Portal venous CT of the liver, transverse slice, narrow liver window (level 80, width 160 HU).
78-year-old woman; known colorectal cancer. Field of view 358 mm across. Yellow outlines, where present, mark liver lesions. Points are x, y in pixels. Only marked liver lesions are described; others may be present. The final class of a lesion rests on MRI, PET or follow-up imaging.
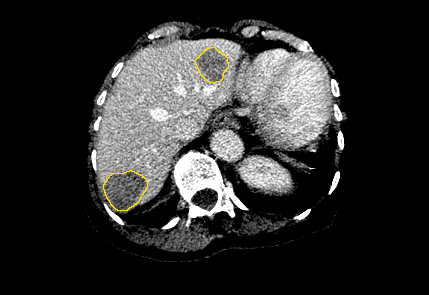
FINDINGS: Two marked liver lesions are seen on this slice. (1) Rounded hypoattenuating lesion, 36 x 32 mm, in the right hepatic lobe, at (123, 190). (2) Round hypoattenuating lesion, 29 x 26 mm, about 75 HU, in the left hepatic lobe, at (211, 63). Lesion 1's attenuation is about 60 HU; the background liver is about 100 HU.
Impression: Two liver lesions, one in each lobe, the larger 36 mm on this slice.
Result of further work-up: Both were malignant.